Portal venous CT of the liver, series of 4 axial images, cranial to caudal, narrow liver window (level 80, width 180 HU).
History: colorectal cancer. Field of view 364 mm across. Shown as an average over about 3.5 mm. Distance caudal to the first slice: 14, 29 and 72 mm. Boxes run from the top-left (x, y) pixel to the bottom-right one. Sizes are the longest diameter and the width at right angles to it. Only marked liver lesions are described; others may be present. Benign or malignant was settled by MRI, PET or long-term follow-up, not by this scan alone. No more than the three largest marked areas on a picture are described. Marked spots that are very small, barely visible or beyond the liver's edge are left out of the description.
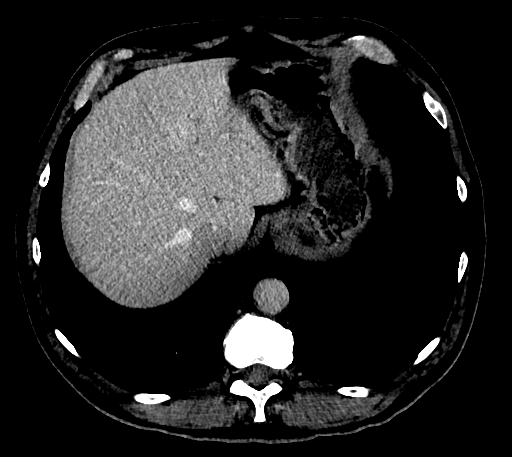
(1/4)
No focal lesion was marked in the liver shown. Liver attenuation is about 95 HU.
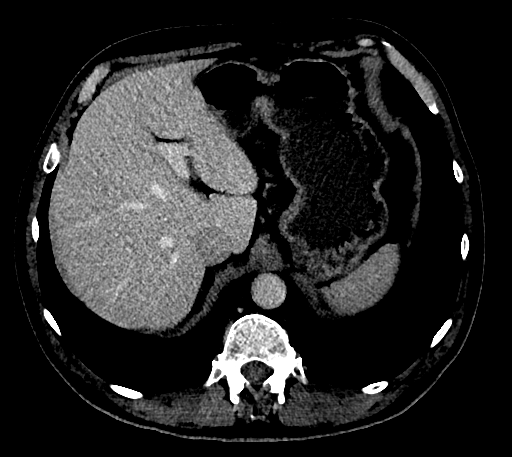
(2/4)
No liver lesion is outlined on this slice. Liver attenuation is about 90 HU.
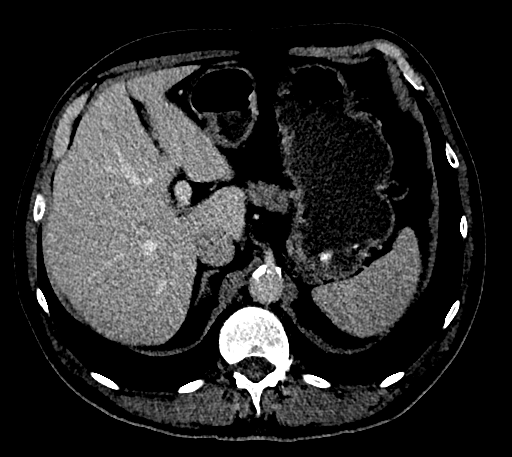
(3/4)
No focal lesion was marked in the liver shown. The liver measures about 90 HU.
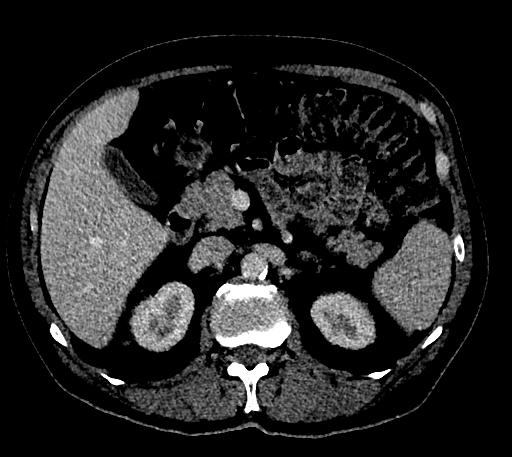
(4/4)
No focal liver lesion is marked on this slice. Liver attenuation is about 90 HU.
IMPRESSION: No liver lesion was marked on any slice.